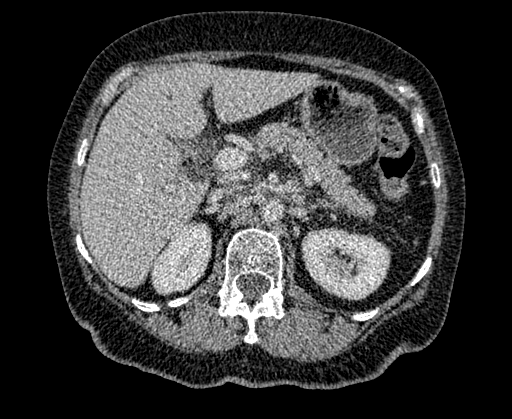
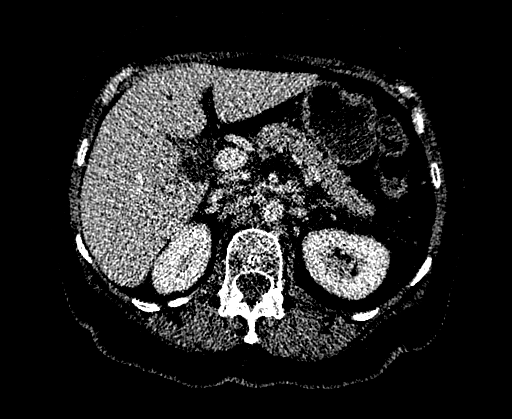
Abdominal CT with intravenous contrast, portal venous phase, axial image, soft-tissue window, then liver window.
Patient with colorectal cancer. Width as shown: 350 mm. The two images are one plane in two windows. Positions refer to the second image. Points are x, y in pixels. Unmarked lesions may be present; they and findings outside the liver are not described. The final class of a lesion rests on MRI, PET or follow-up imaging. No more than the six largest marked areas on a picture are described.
{"findings": "This slice shows two marked liver lesions. (1) 1.2 x 0.9 cm markedly hypoattenuating focal lesion in the liver, at (194, 177). (2) 0.7 x 0.5 cm hypoattenuating focal lesion in the liver, at (168, 98). Lesion 2 is under 1 cm, too small to characterize on CT.", "appearance": "Lesion 1's attenuation is about 5 HU; the adjacent liver is about 85 HU.", "impression": "Two liver lesions, the larger 1.2 cm on this slice.", "outcome": "Both were benign."}